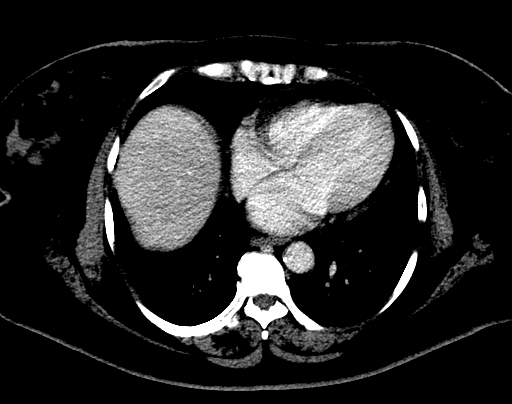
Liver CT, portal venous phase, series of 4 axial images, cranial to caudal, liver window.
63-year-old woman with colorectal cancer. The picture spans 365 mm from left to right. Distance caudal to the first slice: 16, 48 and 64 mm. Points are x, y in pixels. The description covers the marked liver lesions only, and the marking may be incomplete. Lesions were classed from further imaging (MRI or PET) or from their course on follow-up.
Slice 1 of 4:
No liver lesion is outlined on this slice. The liver measures about 90 HU.
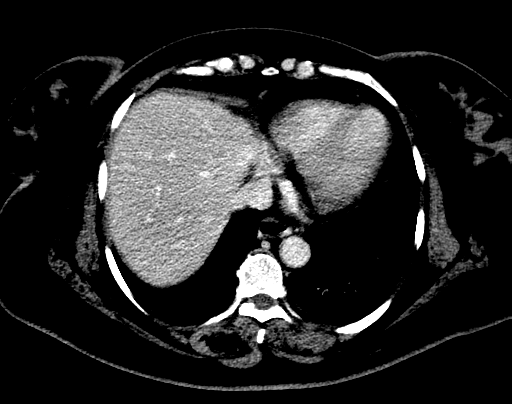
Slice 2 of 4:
No focal liver lesion is marked on this slice. The liver measures about 95 HU.
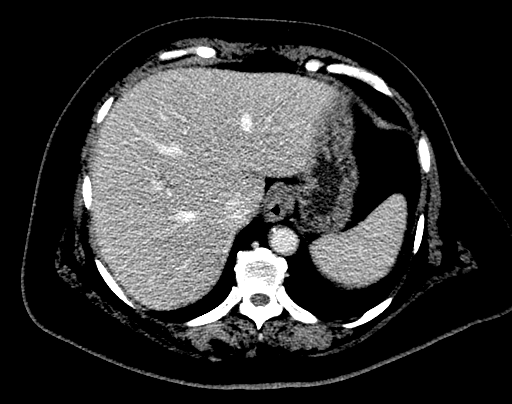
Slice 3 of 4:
No focal lesion was marked in the liver shown. The liver measures about 95 HU.
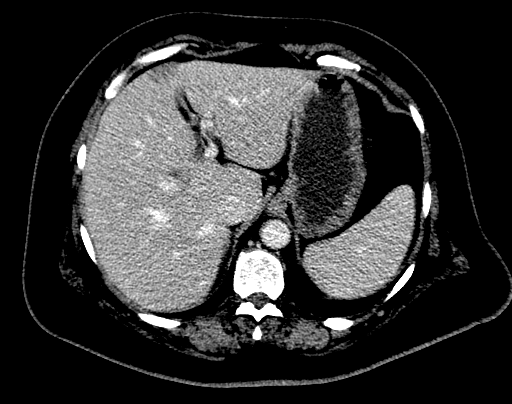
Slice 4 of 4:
No focal lesion was marked in the liver shown. Liver attenuation is about 90 HU.
Conclusion: No focal liver lesion, benign or malignant, was marked in this scan.